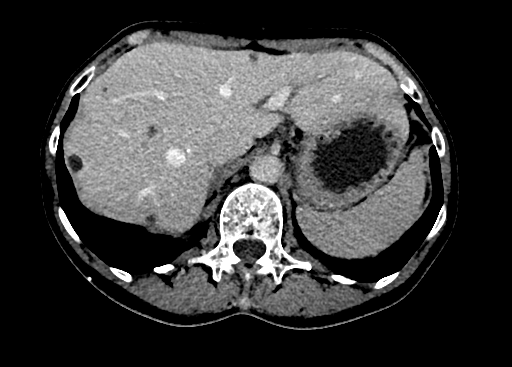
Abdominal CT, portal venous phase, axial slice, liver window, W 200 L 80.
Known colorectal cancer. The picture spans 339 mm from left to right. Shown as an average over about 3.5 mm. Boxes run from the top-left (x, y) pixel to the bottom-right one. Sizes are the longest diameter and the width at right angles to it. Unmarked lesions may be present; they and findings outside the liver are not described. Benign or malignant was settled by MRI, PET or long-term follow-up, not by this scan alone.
FINDINGS: This slice shows five marked liver lesions. (1) 12 x 10 mm markedly hypoattenuating lesion in the right hepatic lobe, subcapsular, within (68, 155) to (83, 171). (2) 8 mm hypoattenuating lesion in the right hepatic lobe, posteriorly, within (147, 215) to (157, 226). (3) Hypoattenuating lesion, 8 mm, in the left hepatic lobe, within (249, 54) to (259, 63). (4) Hypoattenuating lesion, 7 mm, in the right hepatic lobe, with the slice passing through its inferior margin, within (148, 126) to (156, 136). (5) Hypoattenuating lesion, 6 mm, in the right hepatic lobe, anteriorly, with the slice passing through its inferior margin, within (101, 86) to (108, 92). Lesions 2, 3 and 4 are too small to characterize on this CT alone. Lesion 1 measures about 5 HU relative to about 100 HU in the background liver. It is well defined.
Impression: Multiple liver lesions in both lobes, up to 12 mm here. All are hypoattenuating to the liver.
Outcome: All of them were classed as benign on MRI, PET or follow-up.